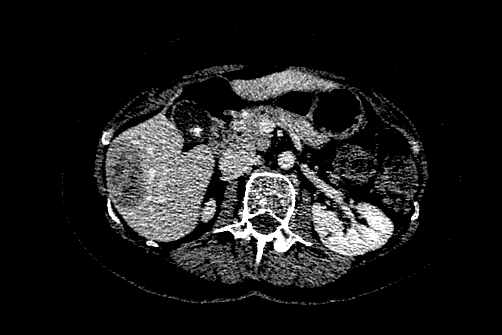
CT abdomen with intravenous contrast, portal venous phase, axial, coronal and sagittal views through a lesion, liver window, W 160 L 90.
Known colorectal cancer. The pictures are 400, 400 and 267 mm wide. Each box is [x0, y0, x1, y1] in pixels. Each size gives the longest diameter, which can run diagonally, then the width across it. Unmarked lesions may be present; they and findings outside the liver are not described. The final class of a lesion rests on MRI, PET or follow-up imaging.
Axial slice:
Oval hypoattenuating mass in the right hepatic lobe, about 5.4 x 3.4 cm. Its attenuation is about 75 HU; the background liver is about 110 HU. It lies within [107, 140, 146, 206].
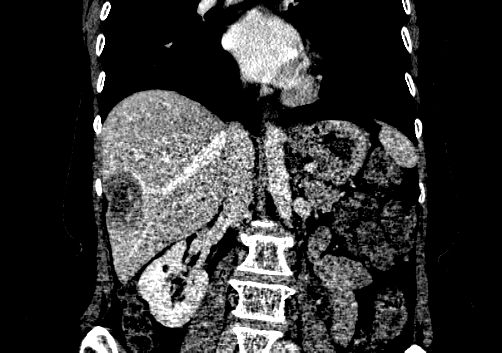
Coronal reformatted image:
4.9 x 3.6 cm. Location on the image: [106, 171, 146, 231].
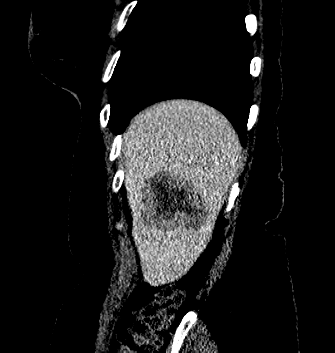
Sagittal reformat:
5.4 x 5.4 cm. Its bounding box is [141, 171, 205, 231].
IMPRESSION: Across all its slices, the lesion extends 3.8 cm transverse, 5.4 cm anteroposterior and 4.9 cm craniocaudal, with a volume of about 41 mL.
Outcome: It was classed as malignant on MRI, PET or follow-up.